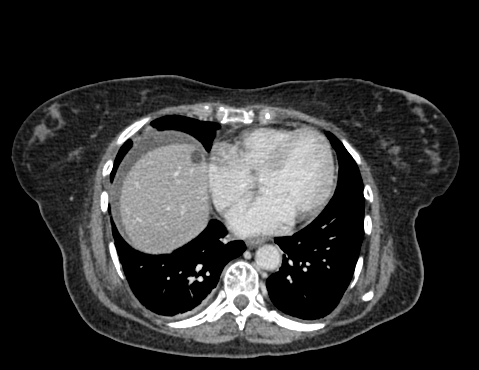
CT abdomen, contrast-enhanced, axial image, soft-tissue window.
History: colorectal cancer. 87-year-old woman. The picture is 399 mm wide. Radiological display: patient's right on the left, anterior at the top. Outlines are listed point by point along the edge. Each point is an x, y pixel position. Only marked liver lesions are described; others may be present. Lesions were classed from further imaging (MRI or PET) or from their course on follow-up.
- Findings: This slice shows a round markedly hypoattenuating lesion of about 1.3 x 1.2 cm in the liver, near the dome.
- Appearance: Its attenuation is about -5 HU; the background liver is about 95 HU. It is well defined.
- Position: Its outline runs through 193,150 197,150 200,153 202,157 202,163 193,164 190,162 189,154.
- Impression: Round markedly hypoattenuating lesion of 1.3 cm in the liver.
- Outcome: On further imaging or long-term follow-up, it proved benign.